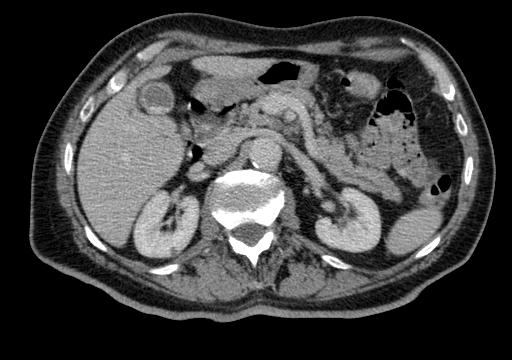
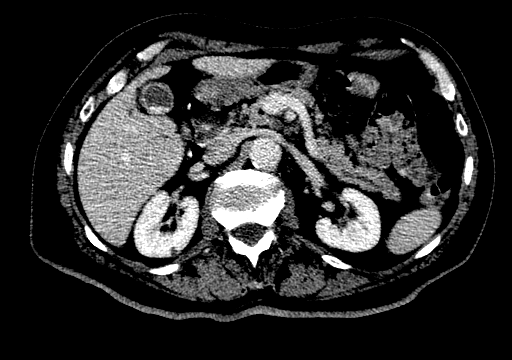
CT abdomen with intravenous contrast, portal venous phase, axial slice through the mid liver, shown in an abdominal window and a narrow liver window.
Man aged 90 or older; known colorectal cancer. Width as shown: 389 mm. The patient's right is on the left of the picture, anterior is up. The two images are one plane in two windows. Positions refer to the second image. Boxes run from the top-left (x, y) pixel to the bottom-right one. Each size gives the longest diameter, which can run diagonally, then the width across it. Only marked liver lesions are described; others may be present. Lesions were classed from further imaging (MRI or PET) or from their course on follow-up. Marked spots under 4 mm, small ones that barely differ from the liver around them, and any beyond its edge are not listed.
FINDINGS: There is a hypoattenuating lesion in the right lobe, anteriorly, measuring about 9 by 5 mm. It is too small to characterize. Location on the image: (127, 107) to (133, 117).
IMPRESSION: Hypoattenuating lesion in the right lobe, up to 9 mm here.
Outcome: On further imaging or long-term follow-up, it proved benign.